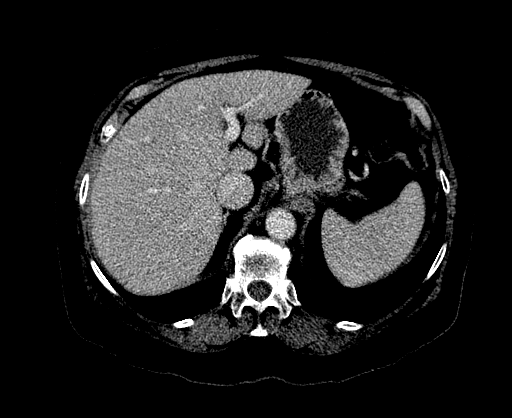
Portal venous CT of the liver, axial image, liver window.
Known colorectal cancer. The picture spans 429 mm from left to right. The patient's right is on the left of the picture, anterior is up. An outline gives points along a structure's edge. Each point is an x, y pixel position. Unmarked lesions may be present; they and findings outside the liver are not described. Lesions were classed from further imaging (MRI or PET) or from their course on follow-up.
Liver: No focal liver lesion is marked on this slice. The liver measures about 90 HU.